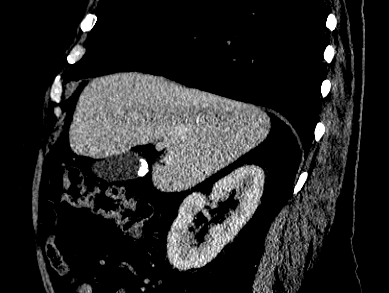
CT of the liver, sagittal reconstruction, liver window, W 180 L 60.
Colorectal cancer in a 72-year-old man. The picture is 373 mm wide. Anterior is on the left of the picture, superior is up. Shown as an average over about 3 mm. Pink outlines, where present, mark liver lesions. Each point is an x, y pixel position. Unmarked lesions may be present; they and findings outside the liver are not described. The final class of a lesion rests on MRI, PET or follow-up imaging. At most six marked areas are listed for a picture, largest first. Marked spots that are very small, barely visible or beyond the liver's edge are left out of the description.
FINDINGS: No focal lesion was marked in the liver shown.